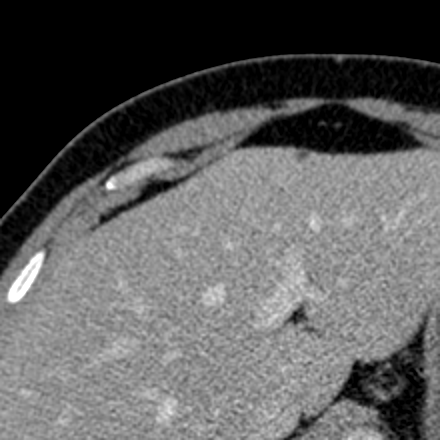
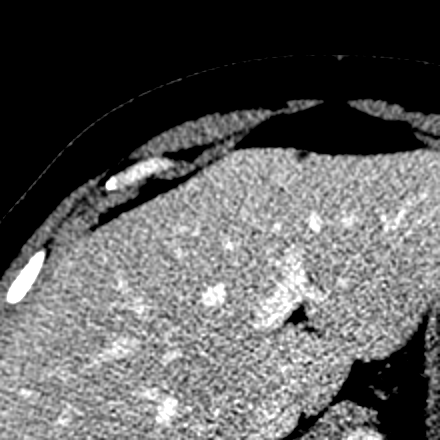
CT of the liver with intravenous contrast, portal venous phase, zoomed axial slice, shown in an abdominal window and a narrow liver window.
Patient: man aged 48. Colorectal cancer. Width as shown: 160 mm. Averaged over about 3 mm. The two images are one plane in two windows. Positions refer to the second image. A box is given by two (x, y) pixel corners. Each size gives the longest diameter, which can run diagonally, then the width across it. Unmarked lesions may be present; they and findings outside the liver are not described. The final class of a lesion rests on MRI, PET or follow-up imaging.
FINDINGS: There is a hypoattenuating lesion in the left hepatic lobe, subcapsular, measuring about 0.6 x 0.4 cm. It is too small to characterize. Its bounding box is (294, 148)-(307, 163).
IMPRESSION: Hypoattenuating lesion in the left hepatic lobe, up to 0.6 cm here.
Outcome: It was classed as benign on MRI, PET or follow-up.